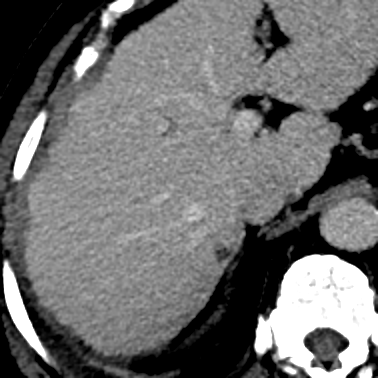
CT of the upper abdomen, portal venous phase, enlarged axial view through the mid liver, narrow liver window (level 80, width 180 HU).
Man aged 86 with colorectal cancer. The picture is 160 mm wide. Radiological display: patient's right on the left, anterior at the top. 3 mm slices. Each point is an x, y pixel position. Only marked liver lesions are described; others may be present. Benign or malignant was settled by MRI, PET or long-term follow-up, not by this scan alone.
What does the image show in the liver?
Hypoattenuating focal lesion in the right lobe, about 8 mm.
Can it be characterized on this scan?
It is under 1 cm, too small to characterize on CT.
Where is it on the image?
It lies at (224, 254).
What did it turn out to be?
On further imaging or long-term follow-up, it proved benign.